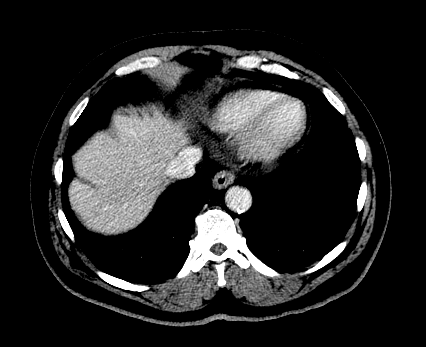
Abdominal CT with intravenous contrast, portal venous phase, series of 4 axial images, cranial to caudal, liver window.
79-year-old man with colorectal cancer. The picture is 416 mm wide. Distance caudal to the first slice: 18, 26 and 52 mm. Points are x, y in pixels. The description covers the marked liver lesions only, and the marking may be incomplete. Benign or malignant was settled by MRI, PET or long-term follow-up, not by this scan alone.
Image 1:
No liver lesion is outlined on this slice. The liver measures about 85 HU.
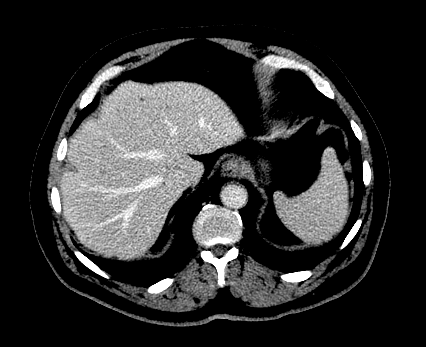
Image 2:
A hypoattenuating lesion is seen in the liver; it measures about 6 mm on this slice. It is too small to characterize. It lies at (141, 99).
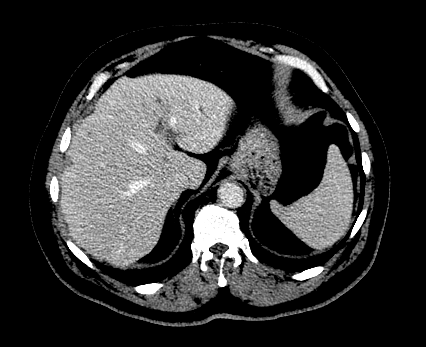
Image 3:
This slice shows a hypoattenuating lesion of about 5 x 3 mm in the left hepatic lobe. It is too small to characterize on this CT alone. Position: (200, 109).
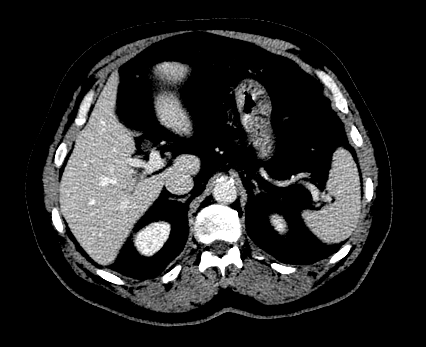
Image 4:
No focal lesion was marked in the liver shown. The liver measures about 90 HU.
Summary: The scan shows two marked liver lesions.
Outcome: Both were classed as benign on MRI, PET or follow-up.